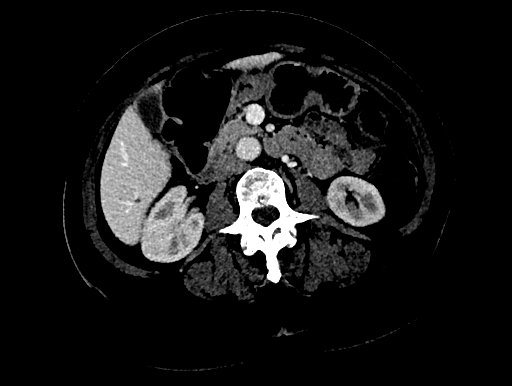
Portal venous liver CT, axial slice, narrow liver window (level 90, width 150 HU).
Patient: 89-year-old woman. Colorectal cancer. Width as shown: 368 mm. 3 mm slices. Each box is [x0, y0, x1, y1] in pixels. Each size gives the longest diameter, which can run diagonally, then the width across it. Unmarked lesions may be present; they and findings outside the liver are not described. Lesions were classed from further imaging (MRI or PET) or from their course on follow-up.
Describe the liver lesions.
Hypoattenuating lesion in the right liver lobe, about 5 x 3 mm.
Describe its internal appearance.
It is too small to characterize.
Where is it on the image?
Position: [134, 199, 140, 202].
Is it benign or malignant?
It was classed as benign on MRI, PET or follow-up.